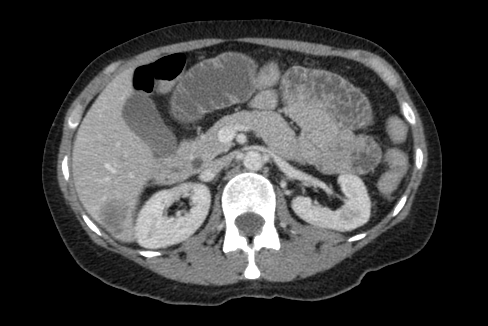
Abdominal CT with intravenous contrast, portal venous phase, axial image, soft-tissue window, W 400 L 50.
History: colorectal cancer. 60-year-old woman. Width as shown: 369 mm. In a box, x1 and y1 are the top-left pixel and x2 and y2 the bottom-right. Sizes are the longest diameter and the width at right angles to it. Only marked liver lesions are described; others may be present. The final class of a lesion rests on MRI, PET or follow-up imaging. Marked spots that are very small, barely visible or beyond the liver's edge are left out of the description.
Description: There is a rounded heterogeneous lesion in the right liver lobe, posteriorly, measuring about 26 by 22 mm. Its attenuation varies from about 40 to 65 HU, relative to about 105 HU in the background liver. Location on the image: x1=101 y1=200 x2=128 y2=233.
Conclusion: Rounded heterogeneous lesion of 26 mm in the right liver lobe.
Outcome: On further imaging or long-term follow-up, it proved malignant.